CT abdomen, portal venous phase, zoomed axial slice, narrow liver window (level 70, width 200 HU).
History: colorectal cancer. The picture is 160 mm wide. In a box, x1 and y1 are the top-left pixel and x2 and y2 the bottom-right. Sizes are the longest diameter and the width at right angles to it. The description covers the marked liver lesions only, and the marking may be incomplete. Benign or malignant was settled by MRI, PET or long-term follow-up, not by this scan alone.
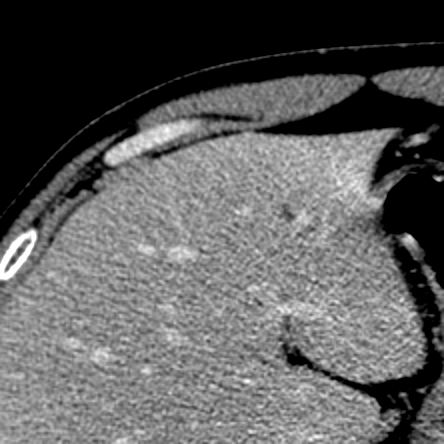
- Findings: There is a hypoattenuating focal lesion in the left liver lobe, measuring about 0.7 cm.
- Appearance: It is too small to characterize.
- Position: x1=280 y1=204 x2=297 y2=223.
- Impression: Hypoattenuating focal lesion in the left liver lobe, 0.7 cm on this slice.
- Outcome: MRI, PET or follow-up imaging showed it to be benign.